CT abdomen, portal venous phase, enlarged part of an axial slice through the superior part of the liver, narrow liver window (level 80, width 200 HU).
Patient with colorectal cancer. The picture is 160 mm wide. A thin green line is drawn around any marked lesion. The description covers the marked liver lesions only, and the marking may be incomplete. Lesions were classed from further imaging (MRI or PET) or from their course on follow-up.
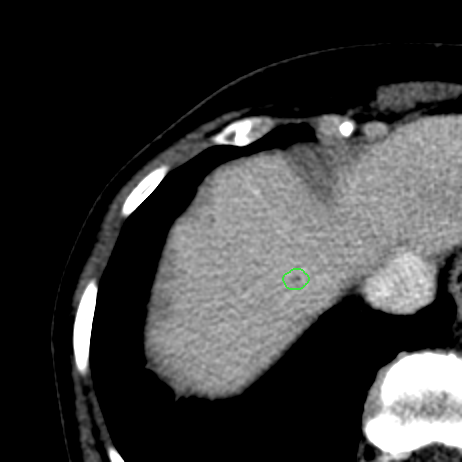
A hypoattenuating lesion is seen in the right liver lobe, near the dome; it measures about 5 x 3 mm on this slice. It is too small to characterize. MRI, PET or follow-up imaging showed it to be benign.